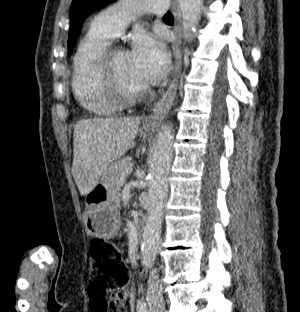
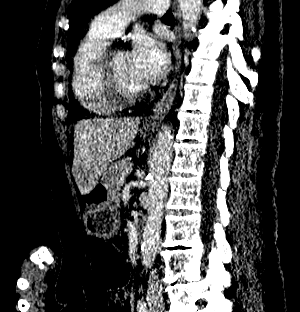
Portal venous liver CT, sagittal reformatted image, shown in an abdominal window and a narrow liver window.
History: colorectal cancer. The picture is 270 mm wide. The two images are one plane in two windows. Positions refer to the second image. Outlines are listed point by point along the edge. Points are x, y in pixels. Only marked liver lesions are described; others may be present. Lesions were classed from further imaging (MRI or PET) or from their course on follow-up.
{"findings": "There is a mildly hypoattenuating lesion in the left lobe, measuring about 26 by 24 mm.", "appearance": "It has about 15 HU lower attenuation than the background liver (80 versus 95 HU).", "position": "(78, 163) (96, 164) (96, 167) (94, 170) (90, 172) (90, 174) (93, 176) (92, 177) (93, 183) (91, 183) (90, 186) (85, 189) (80, 187) (79, 183) (75, 178) (75, 175) (73, 174) (74, 165).", "impression": "Mildly hypoattenuating lesion in the left lobe, 26 mm on this plane.", "outcome": "Malignant lesion."}